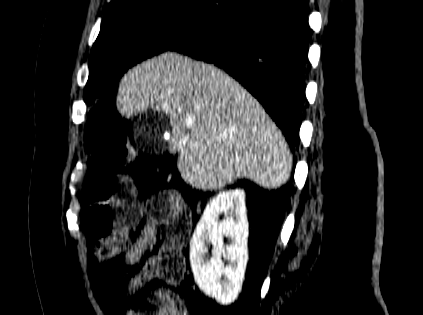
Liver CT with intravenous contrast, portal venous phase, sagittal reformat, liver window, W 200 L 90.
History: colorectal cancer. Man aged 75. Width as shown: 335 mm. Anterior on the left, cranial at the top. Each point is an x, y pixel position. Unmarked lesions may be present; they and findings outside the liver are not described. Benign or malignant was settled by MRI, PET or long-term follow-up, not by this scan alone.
No focal liver lesion is marked on this plane. Liver attenuation is about 110 HU.